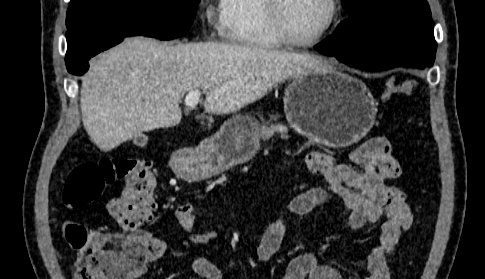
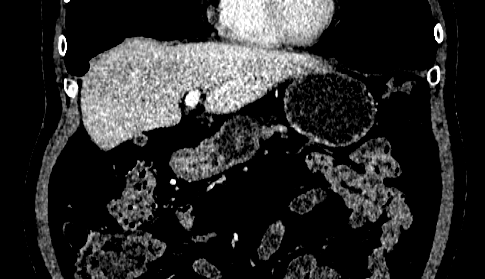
Liver CT, portal venous phase, coronal reformat, shown in an abdominal window and a narrow liver window.
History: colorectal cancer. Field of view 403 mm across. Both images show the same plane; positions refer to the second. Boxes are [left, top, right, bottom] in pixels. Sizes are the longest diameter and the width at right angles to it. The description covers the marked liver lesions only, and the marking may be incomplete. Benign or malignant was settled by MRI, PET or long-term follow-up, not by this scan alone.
- Findings: No liver lesion was outlined on this plane. The liver measures about 90 HU.